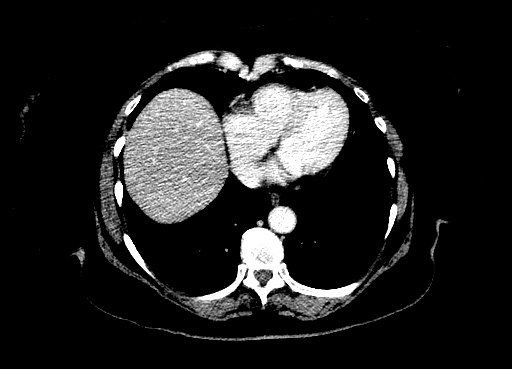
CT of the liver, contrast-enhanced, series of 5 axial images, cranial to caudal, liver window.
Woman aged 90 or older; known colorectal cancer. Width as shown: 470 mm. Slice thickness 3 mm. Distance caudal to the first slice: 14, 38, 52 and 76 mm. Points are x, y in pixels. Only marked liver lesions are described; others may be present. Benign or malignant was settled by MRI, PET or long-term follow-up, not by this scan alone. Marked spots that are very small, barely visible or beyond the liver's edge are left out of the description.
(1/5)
No focal liver lesion is marked on this slice. The liver measures about 65 HU.
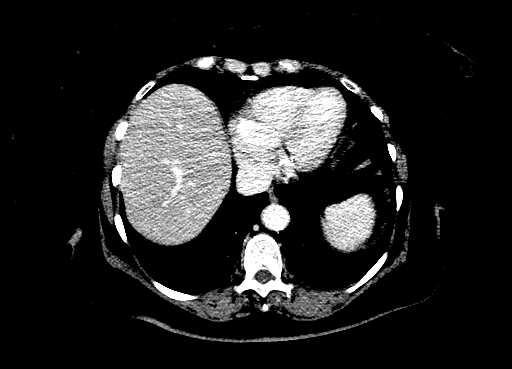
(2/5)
No liver lesion is outlined on this slice. The liver measures about 70 HU.
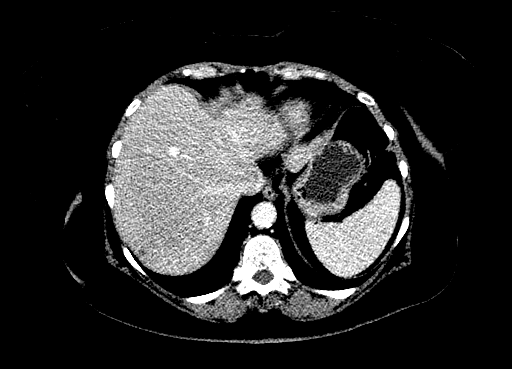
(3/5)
There is an ovoid hypoattenuating lesion in the right lobe, posteriorly, subcapsular, measuring about 11 by 7 mm. It measures about 30 HU relative to about 60 HU in the background liver. Location on the image: (141, 252).
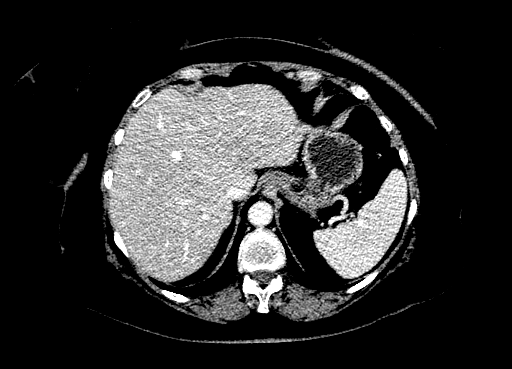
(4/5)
No focal lesion was marked in the liver shown. Liver attenuation is about 75 HU.
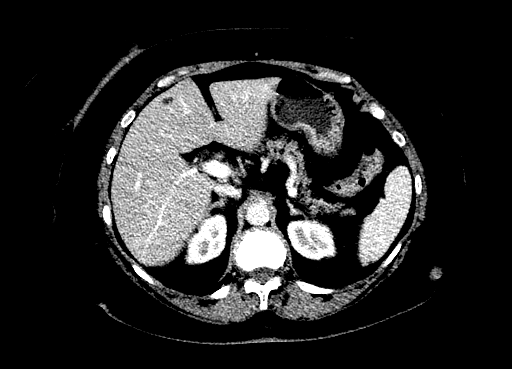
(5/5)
Oval markedly hypoattenuating lesion in the liver, about 13 by 9 mm. It has about 60 HU lower attenuation than the background liver (10 versus 70 HU). It is well defined. Position: (166, 101).
IMPRESSION: These slices show two marked liver lesions. The larger has a longest axial diameter of 14 mm over all slices and a craniocaudal extent of 6 mm; its volume is about 0.47 mL.
Outcome: Both were benign.